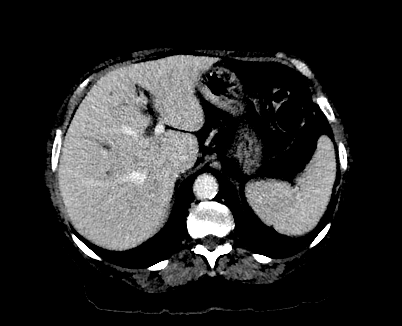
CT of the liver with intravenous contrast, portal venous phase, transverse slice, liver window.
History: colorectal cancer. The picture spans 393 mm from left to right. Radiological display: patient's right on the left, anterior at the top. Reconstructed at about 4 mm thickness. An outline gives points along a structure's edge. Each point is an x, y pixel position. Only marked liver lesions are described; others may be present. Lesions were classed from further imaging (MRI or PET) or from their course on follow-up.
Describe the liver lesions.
There is a mildly hypoattenuating focal lesion in the liver, measuring about 25 by 12 mm. This is a slice through the superior margin of the lesion.
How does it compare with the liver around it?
It measures about 75 HU relative to about 85 HU in the background liver.
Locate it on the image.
Its edge follows 152,167 156,170 157,173 156,177 158,178 158,181 160,184 159,191 152,191 150,189 148,183 147,172 148,169.
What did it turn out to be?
It was classed as benign on MRI, PET or follow-up.